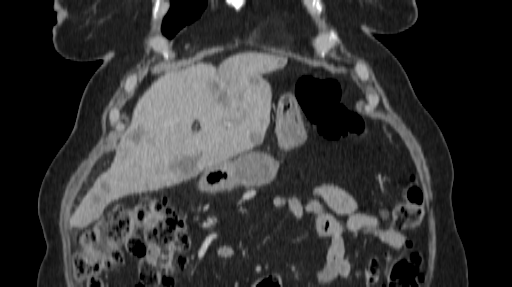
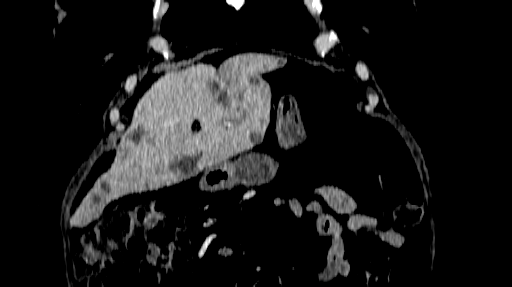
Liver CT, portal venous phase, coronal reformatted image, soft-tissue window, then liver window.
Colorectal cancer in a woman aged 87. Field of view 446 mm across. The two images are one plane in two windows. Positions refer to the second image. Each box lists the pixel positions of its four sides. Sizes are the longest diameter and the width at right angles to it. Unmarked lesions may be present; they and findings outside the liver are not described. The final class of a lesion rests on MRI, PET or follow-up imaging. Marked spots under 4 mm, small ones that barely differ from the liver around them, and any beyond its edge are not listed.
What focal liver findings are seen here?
This plane shows at least eight marked areas in the liver.
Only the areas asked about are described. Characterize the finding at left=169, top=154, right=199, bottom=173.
Ovoid hypoattenuating lesion in the liver, about 2.9 x 2.1 cm. This plane passes through the posterior margin of the lesion. It has about 45 HU lower attenuation than the background liver (35 versus 80 HU). It proved malignant.
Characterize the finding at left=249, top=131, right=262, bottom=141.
Hypoattenuating focal lesion in the left hepatic lobe, subcapsular, about 1.2 x 1.0 cm. It measures about 50 HU relative to about 85 HU in the background liver. It proved malignant.
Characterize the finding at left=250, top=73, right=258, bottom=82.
Hypoattenuating lesion in the left liver lobe, about 0.9 cm. It is too small to characterize on this CT alone. On further imaging or long-term follow-up, it proved malignant.